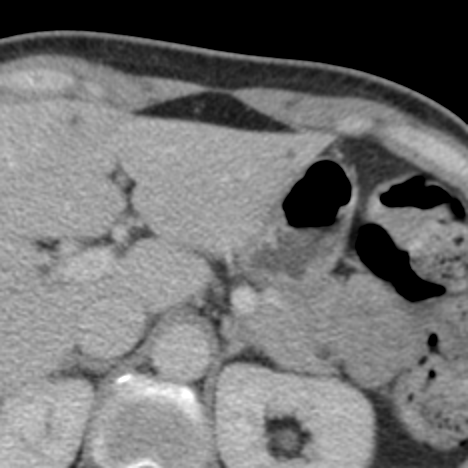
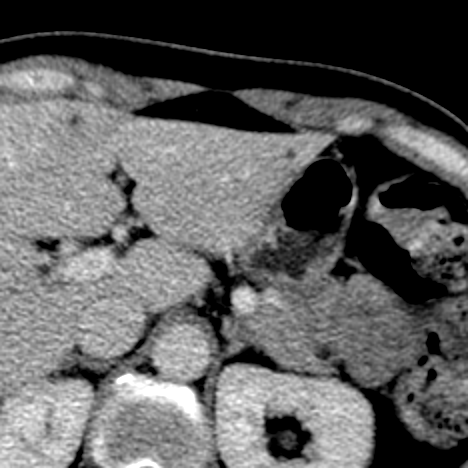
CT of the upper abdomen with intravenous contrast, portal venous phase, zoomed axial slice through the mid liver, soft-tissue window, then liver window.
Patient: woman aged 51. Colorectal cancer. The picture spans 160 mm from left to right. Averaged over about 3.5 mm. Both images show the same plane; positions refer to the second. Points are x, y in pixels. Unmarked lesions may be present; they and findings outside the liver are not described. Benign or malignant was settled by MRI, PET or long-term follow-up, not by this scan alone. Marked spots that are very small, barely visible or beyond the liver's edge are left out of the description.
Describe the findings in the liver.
A hypoattenuating lesion is seen in the left liver lobe; it measures about 6 by 4 mm on this slice.
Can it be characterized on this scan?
It is too small to characterize on this CT alone.
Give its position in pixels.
Position: (76, 120).
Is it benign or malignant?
MRI, PET or follow-up imaging showed it to be benign.